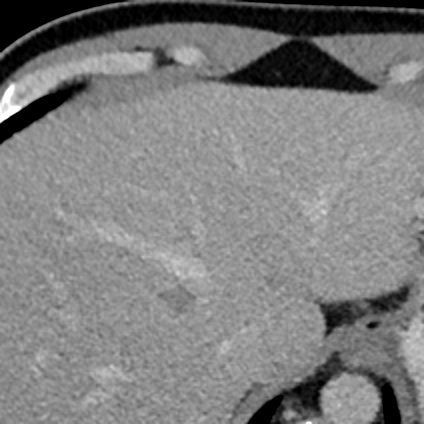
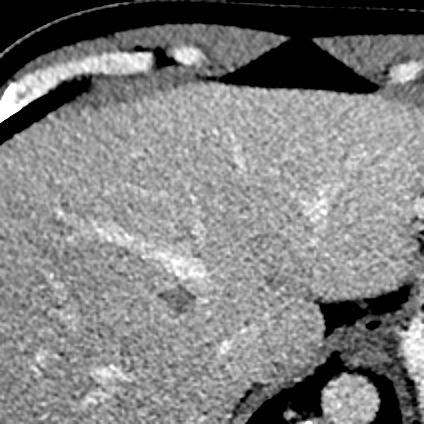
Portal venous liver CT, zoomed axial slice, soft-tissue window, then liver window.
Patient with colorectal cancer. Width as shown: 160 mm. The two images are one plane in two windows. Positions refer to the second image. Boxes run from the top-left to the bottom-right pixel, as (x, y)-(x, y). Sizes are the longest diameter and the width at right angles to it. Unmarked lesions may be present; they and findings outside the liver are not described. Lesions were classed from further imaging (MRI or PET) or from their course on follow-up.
- Findings: This slice shows a hypoattenuating lesion of about 15 by 10 mm in the liver.
- Appearance: Its attenuation is about 60 HU; the background liver is about 90 HU.
- Position: It lies within (156, 284)-(195, 311).
- Impression: Hypoattenuating lesion in the liver, up to 15 mm here.
- Outcome: Benign lesion.